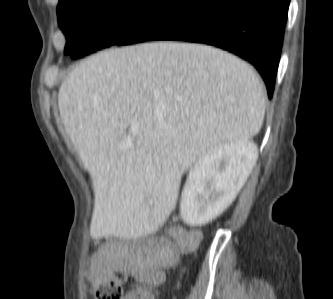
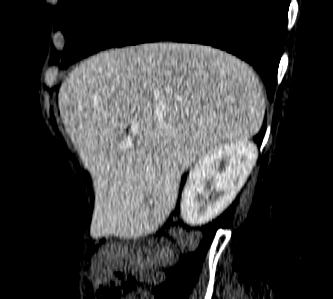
Liver CT with intravenous contrast, portal venous phase, sagittal reconstruction, shown in an abdominal window and a narrow liver window.
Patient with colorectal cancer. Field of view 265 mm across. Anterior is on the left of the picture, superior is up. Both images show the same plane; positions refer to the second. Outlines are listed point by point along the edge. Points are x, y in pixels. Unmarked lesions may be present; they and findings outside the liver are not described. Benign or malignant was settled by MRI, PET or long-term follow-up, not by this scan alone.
{"findings": "No liver lesion was outlined on this plane. The liver measures about 115 HU."}